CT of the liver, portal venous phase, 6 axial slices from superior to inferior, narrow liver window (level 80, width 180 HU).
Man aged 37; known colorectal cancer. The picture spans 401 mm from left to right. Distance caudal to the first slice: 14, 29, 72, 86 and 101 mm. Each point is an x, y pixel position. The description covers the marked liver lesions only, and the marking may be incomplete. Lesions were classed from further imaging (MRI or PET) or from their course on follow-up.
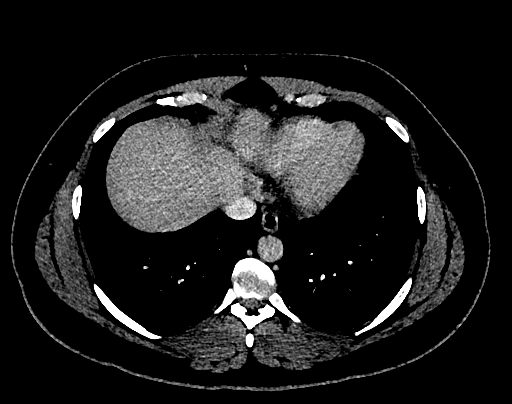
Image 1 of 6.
No liver lesion is outlined on this slice.
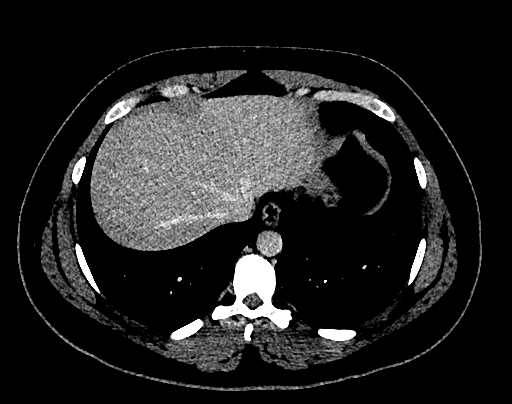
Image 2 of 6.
No focal lesion was marked in the liver shown.
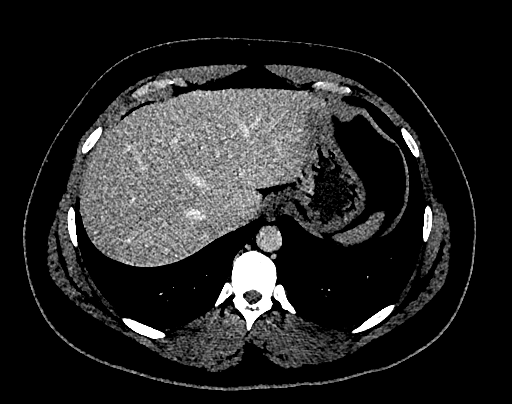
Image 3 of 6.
No liver lesion was outlined on this slice.
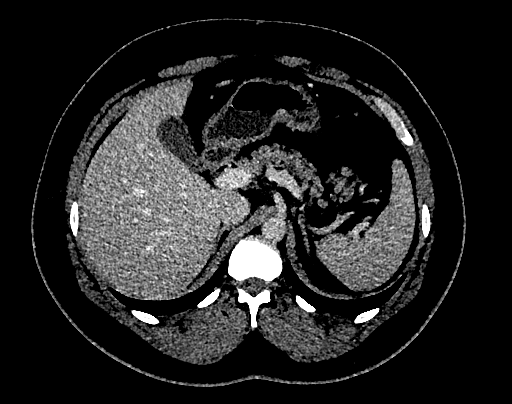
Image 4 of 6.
No focal liver lesion is marked on this slice.
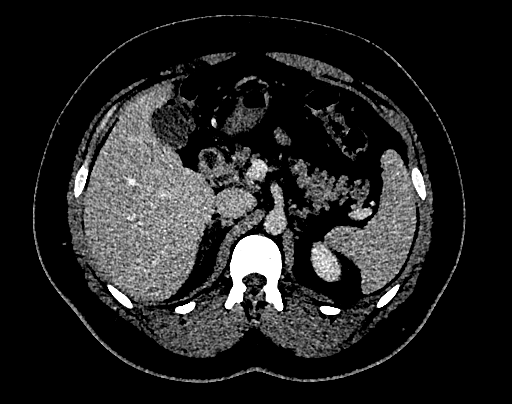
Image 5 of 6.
No liver lesion is outlined on this slice.
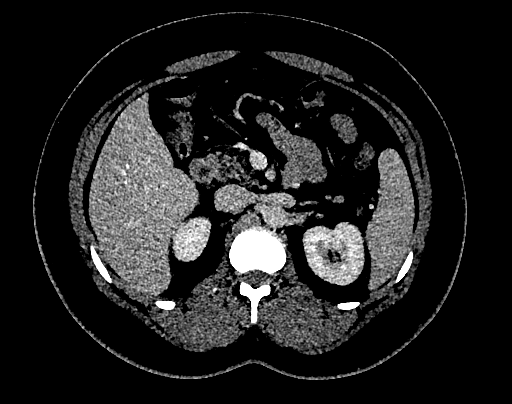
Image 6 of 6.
No focal lesion was marked in the liver shown.
IMPRESSION: No focal liver lesion, benign or malignant, was marked in this scan.